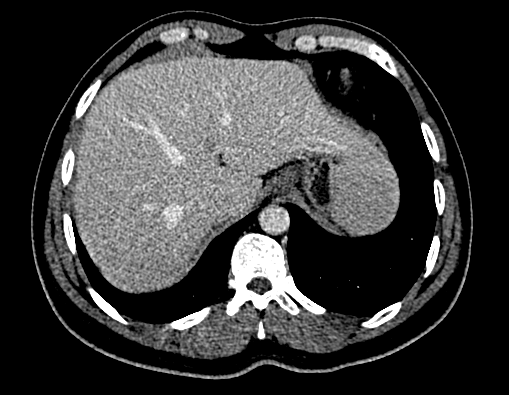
Portal venous abdominal CT, transverse slice, liver window.
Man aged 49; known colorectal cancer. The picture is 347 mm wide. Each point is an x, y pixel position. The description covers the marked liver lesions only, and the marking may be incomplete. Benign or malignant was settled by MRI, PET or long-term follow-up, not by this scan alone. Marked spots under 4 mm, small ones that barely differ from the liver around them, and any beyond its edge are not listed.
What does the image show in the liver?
No focal lesion was marked in the liver shown.